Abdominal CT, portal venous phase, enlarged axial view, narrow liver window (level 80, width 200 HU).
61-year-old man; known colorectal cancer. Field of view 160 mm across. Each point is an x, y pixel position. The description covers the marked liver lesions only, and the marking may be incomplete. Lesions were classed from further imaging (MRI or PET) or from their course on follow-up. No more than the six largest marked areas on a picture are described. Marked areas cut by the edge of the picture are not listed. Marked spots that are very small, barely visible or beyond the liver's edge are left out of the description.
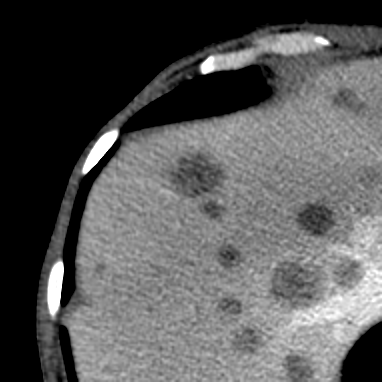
At least eight marked areas are seen in the liver on this slice. Areas 2 and 4 are parts of one outlined lesion. (1) Hypoattenuating lesion, 3.1 x 2.3 cm, in the right liver lobe, at (196, 176). (2) 2.1 x 1.9 cm hypoattenuating focal lesion in the liver, about 60 HU, at (294, 287). (3) 1.4 x 1.4 cm hypoattenuating focal lesion in the liver, about 30 HU, at (317, 219). (4) 1.1 x 1.1 cm rounded hypoattenuating lesion in the right liver lobe, about 65 HU, at (249, 340). (5) Round hypoattenuating lesion, 1.1 x 1.0 cm, about 75 HU, in the liver, at (348, 273). (6) Hypoattenuating lesion, 1.2 x 0.8 cm, about 55 HU, in the left liver lobe, at (346, 99). Area 1 has about 45 HU lower attenuation than the background liver (45 versus 90 HU). MRI, PET or follow-up imaging showed those listed to be malignant.